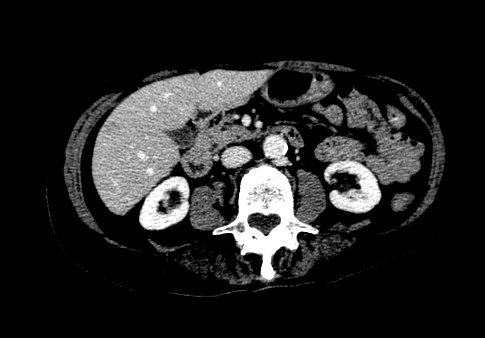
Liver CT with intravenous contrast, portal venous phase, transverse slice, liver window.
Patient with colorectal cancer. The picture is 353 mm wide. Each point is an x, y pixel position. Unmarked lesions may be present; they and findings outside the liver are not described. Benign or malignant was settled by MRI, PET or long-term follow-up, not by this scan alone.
Description: There is a mildly hypoattenuating lesion in the right lobe, measuring about 1.0 x 0.8 cm. Location on the image: (115, 126).
IMPRESSION: Mildly hypoattenuating lesion in the right lobe, up to 1.0 cm here.
Final classification: Malignant lesion.